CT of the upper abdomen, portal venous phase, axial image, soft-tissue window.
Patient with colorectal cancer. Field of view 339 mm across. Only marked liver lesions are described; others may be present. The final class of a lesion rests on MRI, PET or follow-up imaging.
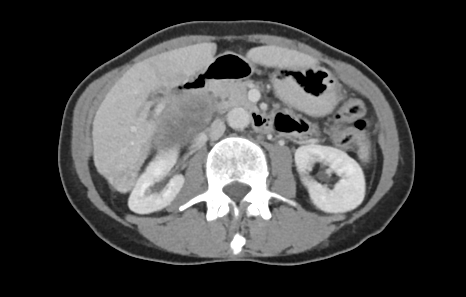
Findings: An oval heterogeneous mass is seen in the liver; it measures about 51 x 32 mm on this slice. This is a slice through the inferior margin of the lesion. Its attenuation varies from about 35 to 70 HU, relative to about 100 HU in the adjacent liver.
Conclusion: Oval heterogeneous mass in the liver, up to 51 mm here.
Outcome: On further imaging or long-term follow-up, it proved malignant.